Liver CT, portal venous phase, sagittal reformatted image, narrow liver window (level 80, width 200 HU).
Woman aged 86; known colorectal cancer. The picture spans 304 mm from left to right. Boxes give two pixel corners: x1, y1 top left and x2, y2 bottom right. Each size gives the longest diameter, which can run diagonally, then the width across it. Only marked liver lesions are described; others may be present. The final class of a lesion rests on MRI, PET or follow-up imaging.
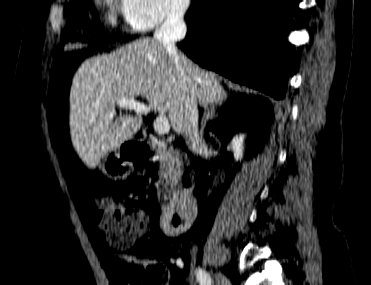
FINDINGS: No focal liver lesion is marked on this plane. Liver attenuation is about 100 HU.